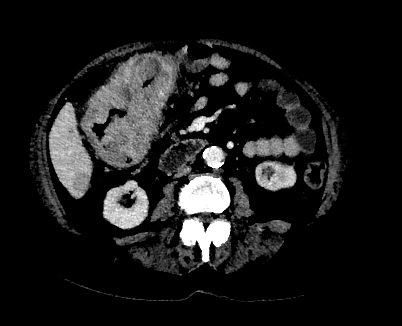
CT of the upper abdomen with intravenous contrast, portal venous phase, axial, coronal and sagittal views through a lesion, liver window.
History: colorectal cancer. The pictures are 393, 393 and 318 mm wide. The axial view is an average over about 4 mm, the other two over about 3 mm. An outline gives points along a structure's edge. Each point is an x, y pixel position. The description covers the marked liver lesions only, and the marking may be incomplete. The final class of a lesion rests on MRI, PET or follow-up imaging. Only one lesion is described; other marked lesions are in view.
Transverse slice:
This slice shows a mildly hypoattenuating lesion of about 2.0 x 1.6 cm in the right liver lobe, subcapsular. It has about 15 HU lower attenuation than the background liver (70 versus 85 HU). Outline: (79, 172) (83, 172) (88, 175) (88, 182) (84, 191) (76, 191) (72, 184) (73, 178) (75, 177) (75, 174) (77, 174).
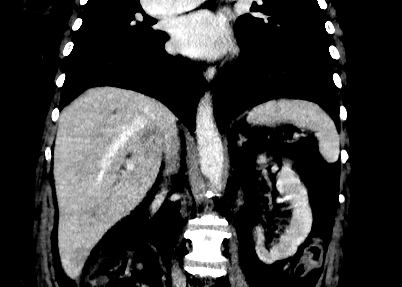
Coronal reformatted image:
2.0 x 1.5 cm. Its edge follows (78, 245) (84, 245) (85, 247) (88, 248) (88, 254) (86, 259) (79, 264) (75, 263) (75, 261) (73, 260) (74, 248) (77, 247).
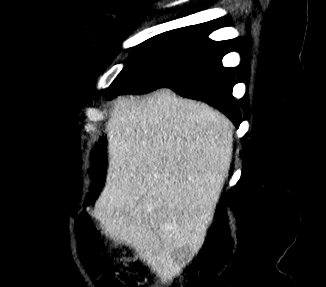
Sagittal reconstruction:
2.2 x 1.7 cm. Outline: (183, 244) (190, 245) (191, 254) (188, 257) (187, 260) (183, 261) (182, 263) (179, 264) (177, 261) (174, 260) (174, 257) (172, 256) (172, 251) (178, 245).
Summary: Across all its slices, the lesion extends 1.7 cm transverse, 2.1 cm anteroposterior and 2.0 cm craniocaudal, with a volume of about 3.3 mL.
Outcome: On further imaging or long-term follow-up, it proved benign.